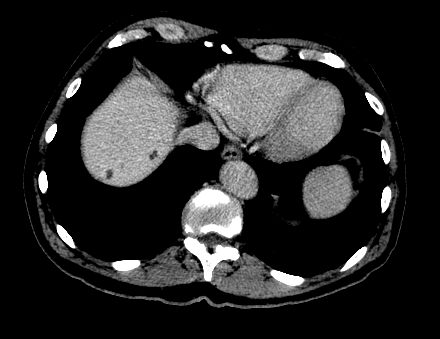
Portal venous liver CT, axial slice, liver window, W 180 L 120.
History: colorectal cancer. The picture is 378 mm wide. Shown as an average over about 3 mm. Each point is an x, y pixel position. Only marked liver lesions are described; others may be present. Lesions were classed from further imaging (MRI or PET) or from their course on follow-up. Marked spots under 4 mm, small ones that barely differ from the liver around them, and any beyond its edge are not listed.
Findings: At least two marked liver lesions are seen on this slice. (1) Ovoid hypoattenuating lesion, 1.1 x 0.8 cm, in the right liver lobe, at (154, 156). (2) Hypoattenuating lesion, 0.9 cm, in the right lobe, at (109, 174). Lesion 1 measures about 90 HU relative to about 150 HU in the background liver. It is well circumscribed.
Summary: Multiple liver lesions in the right lobe, up to 1.1 cm here.
Final classification: Both proved benign.